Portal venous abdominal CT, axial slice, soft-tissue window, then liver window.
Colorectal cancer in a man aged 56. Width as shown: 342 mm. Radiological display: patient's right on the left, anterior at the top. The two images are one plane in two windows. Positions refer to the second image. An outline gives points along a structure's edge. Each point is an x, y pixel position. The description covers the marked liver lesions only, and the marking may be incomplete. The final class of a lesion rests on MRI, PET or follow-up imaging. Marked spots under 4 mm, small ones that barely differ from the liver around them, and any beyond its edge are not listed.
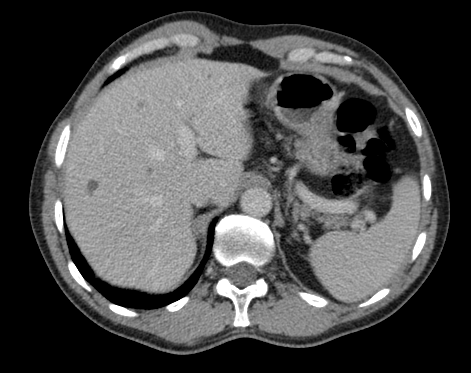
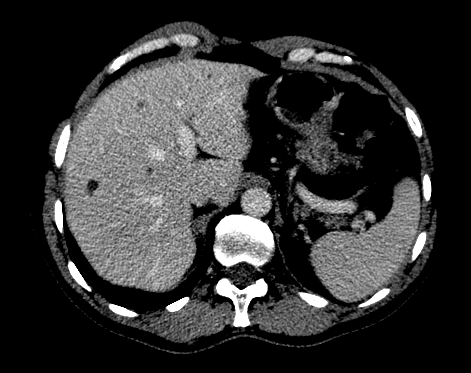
At least three marked liver lesions are seen on this slice. (1) 1.3 x 0.9 cm oval hypoattenuating lesion in the right hepatic lobe, outline 91,179 98,181 98,187 92,195 88,194 86,190 88,181. (2) 0.7 cm hypoattenuating lesion in the liver, outline 140,100 145,100 146,104 143,107 140,107 137,104. (3) 0.4 cm hypoattenuating lesion in the right hepatic lobe, outline 149,167 151,167 152,169 150,171 148,171. Lesions 2 and 3 are under 1 cm, too small to characterize on CT. Lesion 1 has about 75 HU lower attenuation than the background liver (20 versus 95 HU). Its margin is well defined. All of them proved benign.